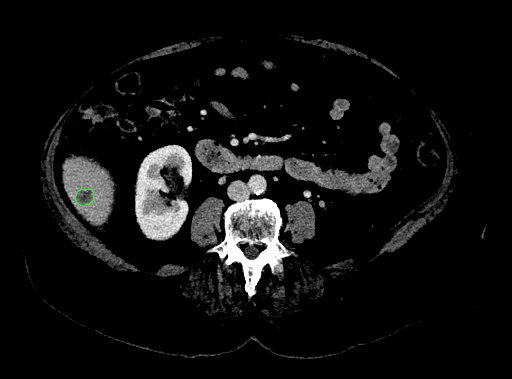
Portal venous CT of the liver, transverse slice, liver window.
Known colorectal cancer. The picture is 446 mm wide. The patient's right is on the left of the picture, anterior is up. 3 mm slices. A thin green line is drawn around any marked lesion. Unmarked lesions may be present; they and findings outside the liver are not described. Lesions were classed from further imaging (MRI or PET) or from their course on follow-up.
Liver: There is a hypoattenuating focal lesion in the right liver lobe, measuring about 16 x 13 mm. Its attenuation is about 40 HU; the background liver is about 80 HU.
Conclusion: Hypoattenuating focal lesion of 16 mm in the right liver lobe.
Outcome: It was classed as malignant on MRI, PET or follow-up.